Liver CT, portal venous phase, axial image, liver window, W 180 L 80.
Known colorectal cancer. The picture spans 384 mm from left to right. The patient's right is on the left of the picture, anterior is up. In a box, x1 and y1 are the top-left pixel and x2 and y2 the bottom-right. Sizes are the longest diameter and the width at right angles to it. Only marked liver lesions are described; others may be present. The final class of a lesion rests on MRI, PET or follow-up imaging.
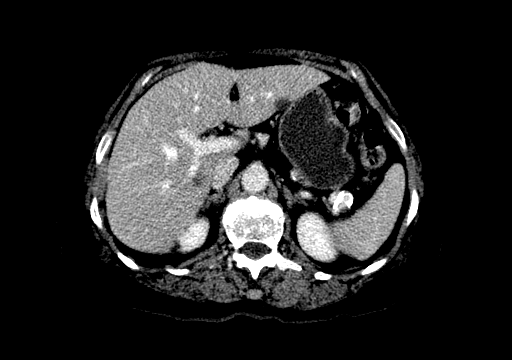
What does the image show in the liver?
Two marked liver lesions are seen on this slice.
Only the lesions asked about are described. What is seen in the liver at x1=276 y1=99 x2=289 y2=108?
Hypoattenuating lesion in the left liver lobe, about 1.0 x 0.7 cm. This slice passes through the inferior margin of the lesion. It proved to be benign.
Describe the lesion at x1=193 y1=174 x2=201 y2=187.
Hypoattenuating lesion in the right liver lobe, about 1.0 x 0.7 cm. This is a slice through the inferior margin of the lesion. It measures about 45 HU relative to about 95 HU in the background liver. It proved benign.